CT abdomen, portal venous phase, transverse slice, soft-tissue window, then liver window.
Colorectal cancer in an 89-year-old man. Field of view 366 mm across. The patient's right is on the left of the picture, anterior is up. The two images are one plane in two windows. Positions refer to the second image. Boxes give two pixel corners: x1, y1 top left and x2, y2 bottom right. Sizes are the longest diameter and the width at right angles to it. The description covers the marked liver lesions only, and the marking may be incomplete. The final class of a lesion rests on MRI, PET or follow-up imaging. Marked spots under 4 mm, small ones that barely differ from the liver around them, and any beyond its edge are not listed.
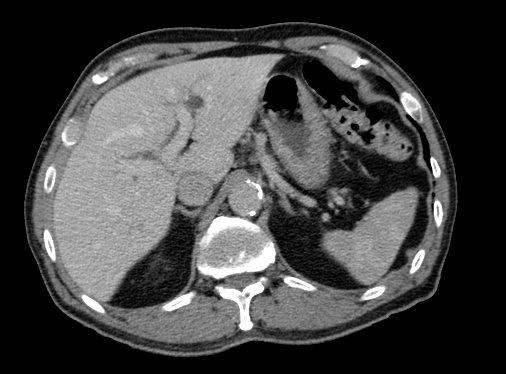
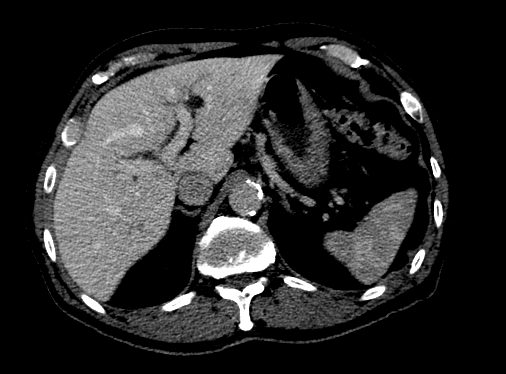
Markedly hypoattenuating lesion in the left hepatic lobe, about 13 x 12 mm. It has about 95 HU lower attenuation than the background liver (15 versus 110 HU). It is well defined. It lies within x1=186 y1=94 x2=203 y2=110. On further imaging or long-term follow-up, it proved benign.